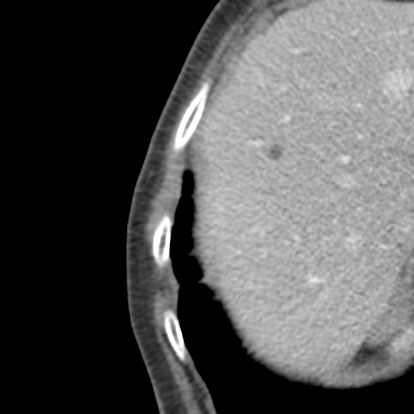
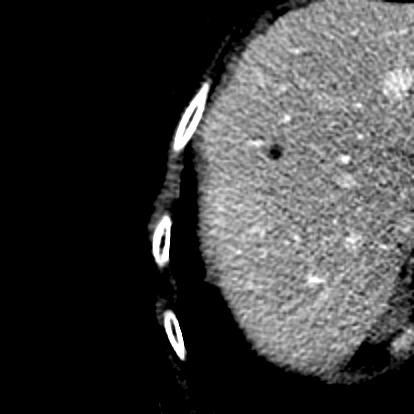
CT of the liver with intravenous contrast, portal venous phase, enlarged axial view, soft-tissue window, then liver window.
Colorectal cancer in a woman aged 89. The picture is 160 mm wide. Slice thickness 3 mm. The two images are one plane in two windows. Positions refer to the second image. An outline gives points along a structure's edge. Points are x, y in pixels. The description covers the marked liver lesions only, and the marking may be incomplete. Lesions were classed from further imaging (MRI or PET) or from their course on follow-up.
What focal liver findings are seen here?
Hypoattenuating focal lesion in the right hepatic lobe, about 8 mm.
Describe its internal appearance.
It is too small to characterize on this CT alone.
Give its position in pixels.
Outline: (274, 142) (279, 142) (285, 148) (285, 155) (277, 161) (270, 161) (264, 150).
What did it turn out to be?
MRI, PET or follow-up imaging showed it to be benign.